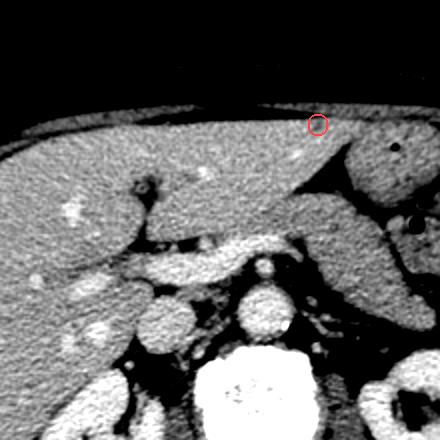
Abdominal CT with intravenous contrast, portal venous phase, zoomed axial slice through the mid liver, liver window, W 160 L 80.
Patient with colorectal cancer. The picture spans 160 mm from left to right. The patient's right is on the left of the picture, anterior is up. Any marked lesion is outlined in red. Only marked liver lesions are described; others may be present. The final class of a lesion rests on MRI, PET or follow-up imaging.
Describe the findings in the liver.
A hypoattenuating lesion is seen in the left liver lobe; it measures about 0.4 cm on this slice.
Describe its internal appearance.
It is under 1 cm, too small to characterize on CT.
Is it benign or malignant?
It was classed as benign on MRI, PET or follow-up.